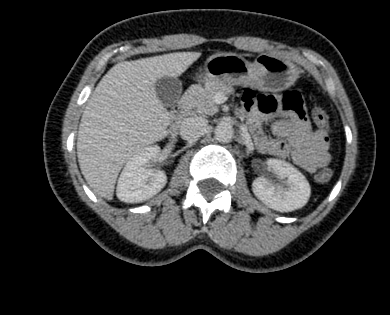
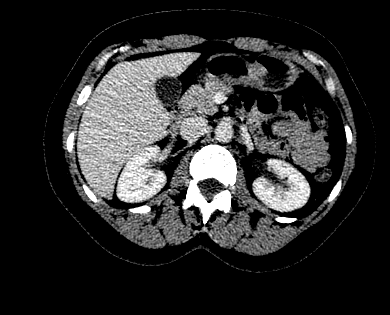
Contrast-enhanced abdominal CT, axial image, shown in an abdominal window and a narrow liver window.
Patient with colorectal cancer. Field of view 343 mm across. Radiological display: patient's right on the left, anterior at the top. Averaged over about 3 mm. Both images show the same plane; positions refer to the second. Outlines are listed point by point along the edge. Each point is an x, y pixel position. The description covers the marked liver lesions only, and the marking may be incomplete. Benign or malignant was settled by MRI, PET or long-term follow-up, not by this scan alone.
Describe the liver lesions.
No focal lesion was marked in the liver shown.